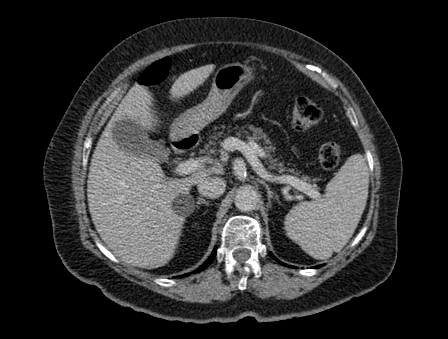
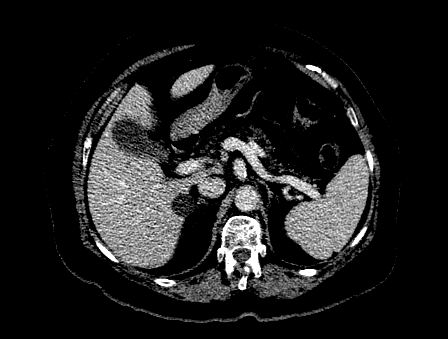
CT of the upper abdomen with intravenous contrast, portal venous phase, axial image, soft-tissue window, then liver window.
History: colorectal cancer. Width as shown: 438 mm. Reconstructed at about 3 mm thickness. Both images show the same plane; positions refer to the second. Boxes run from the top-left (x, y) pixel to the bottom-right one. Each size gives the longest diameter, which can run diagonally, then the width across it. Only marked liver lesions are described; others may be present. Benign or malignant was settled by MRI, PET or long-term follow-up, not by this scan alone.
{"findings": "A markedly hypoattenuating lesion is seen in the right lobe, subcapsular; it measures about 27 x 22 mm on this slice.", "appearance": "It has about 80 HU lower attenuation than the background liver (0 versus 80 HU). Its margin is well defined.", "position": "It lies within (171, 194) to (194, 217).", "impression": "Markedly hypoattenuating lesion in the right lobe, 27 mm on this slice.", "outcome": "Benign lesion."}